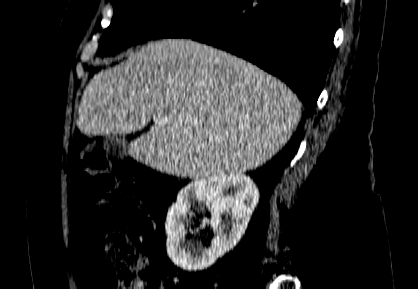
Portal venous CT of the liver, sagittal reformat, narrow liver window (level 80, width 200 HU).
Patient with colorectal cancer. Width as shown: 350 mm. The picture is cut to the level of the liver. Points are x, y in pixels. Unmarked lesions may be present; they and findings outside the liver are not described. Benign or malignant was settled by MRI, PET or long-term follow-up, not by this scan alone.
FINDINGS: No liver lesion was outlined on this plane. The liver measures about 90 HU.